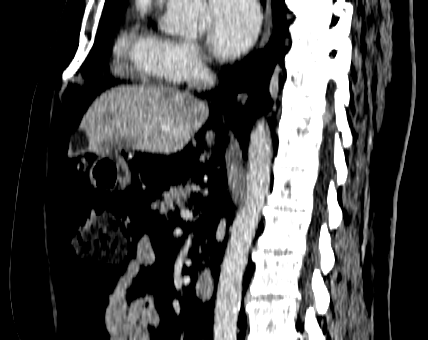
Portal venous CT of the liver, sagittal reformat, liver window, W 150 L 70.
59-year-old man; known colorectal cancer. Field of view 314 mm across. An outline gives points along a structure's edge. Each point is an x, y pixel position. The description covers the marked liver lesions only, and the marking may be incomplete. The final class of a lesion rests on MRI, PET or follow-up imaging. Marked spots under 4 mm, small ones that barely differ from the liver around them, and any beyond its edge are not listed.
At least two marked liver lesions are seen on this plane. (1) 24 x 11 mm hypoattenuating lesion in the left hepatic lobe, with the plane passing through its left margin, outline 112,139 129,139 129,146 127,146 126,149 118,149 117,154 104,154 104,151 102,149 99,149 98,145 105,144 106,147 109,145 107,143 111,142. (2) 17 x 14 mm markedly hypoattenuating lesion in the left hepatic lobe, subcapsular, outline 72,131 84,132 83,134 87,136 88,140 86,149 79,149 78,152 71,152 70,140. Lesion 1's attenuation is about 50 HU; the background liver is about 80 HU. Malignant: lesion 1. Benign: lesion 2.